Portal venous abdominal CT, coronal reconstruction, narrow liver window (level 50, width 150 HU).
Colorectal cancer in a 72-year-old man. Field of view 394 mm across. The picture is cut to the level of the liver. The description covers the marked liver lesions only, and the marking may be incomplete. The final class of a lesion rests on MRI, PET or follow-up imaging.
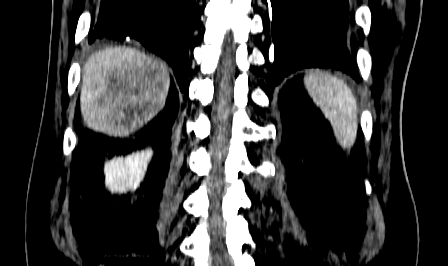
- Findings: Heterogeneous mass lesion in the right hepatic lobe, about 66 by 56 mm.
- Appearance: Its attenuation varies from about 35 to 55 HU, relative to about 70 HU in the background liver.
- Impression: Heterogeneous mass lesion of 66 mm in the right hepatic lobe.
- Outcome: Malignant lesion.